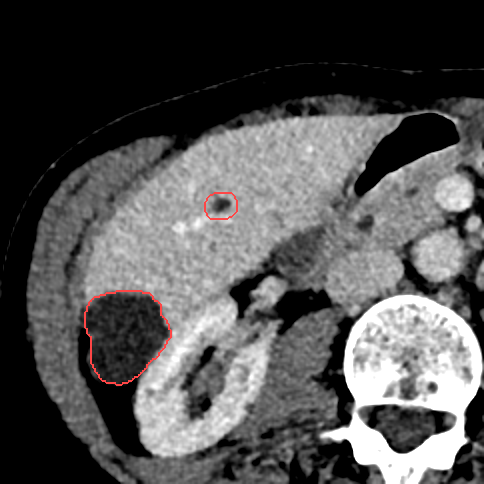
Liver CT with intravenous contrast, portal venous phase, enlarged part of an axial slice through the inferior liver, liver window.
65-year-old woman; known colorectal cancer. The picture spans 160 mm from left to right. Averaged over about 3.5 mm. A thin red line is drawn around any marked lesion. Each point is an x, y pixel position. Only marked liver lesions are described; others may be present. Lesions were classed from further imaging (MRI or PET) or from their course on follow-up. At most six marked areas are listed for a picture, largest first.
{"findings": "Two focal liver lesions are marked on this slice. (1) Rounded markedly hypoattenuating focal lesion, 32 by 29 mm, in the right lobe, inferiorly, subcapsular, at (127, 331). (2) Hypoattenuating focal lesion, 8 by 6 mm, in the liver, at (221, 205). Lesion 2 is too small to characterize.", "appearance": "Lesion 1 measures about 10 HU relative to about 110 HU in the background liver. It is well defined.", "impression": "Two liver lesions, the larger 32 mm on this slice.", "outcome": "Both were benign."}